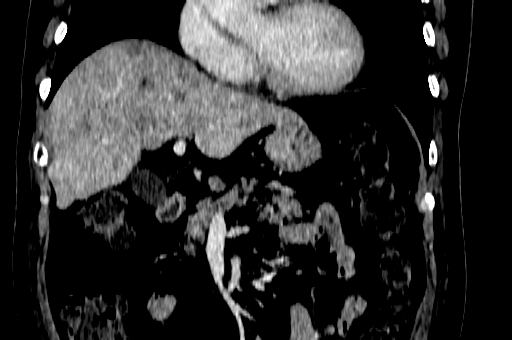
Abdominal CT with intravenous contrast, portal venous phase, coronal reformatted image, liver window.
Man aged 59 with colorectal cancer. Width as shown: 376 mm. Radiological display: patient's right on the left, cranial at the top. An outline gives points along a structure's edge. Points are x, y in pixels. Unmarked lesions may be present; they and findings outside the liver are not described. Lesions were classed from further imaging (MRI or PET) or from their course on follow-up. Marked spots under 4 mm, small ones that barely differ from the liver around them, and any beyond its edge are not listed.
{"findings": "At least four marked liver lesions are seen on this plane. (1) 16 x 13 mm hypoattenuating lesion in the liver, outline (141, 74) (157, 75) (153, 75) (152, 77) (157, 78) (157, 84) (154, 84) (153, 86) (158, 88) (139, 89) (138, 79). (2) 16 x 12 mm mildly hypoattenuating lesion in the right liver lobe, about 65 HU, outline (80, 120) (86, 120) (86, 122) (91, 125) (91, 130) (88, 132) (90, 134) (78, 135) (76, 138) (75, 135) (72, 135) (72, 131) (74, 131) (75, 128) (78, 127) (78, 124) (80, 123) (78, 121). (3) 12 x 8 mm hypoattenuating lesion in the liver, about 50 HU, outline (172, 90) (182, 90) (183, 94) (186, 95) (186, 97) (184, 98) (184, 100) (175, 100) (175, 95). (4) Hypoattenuating lesion, 7 mm, in the right lobe, with the plane passing through its anterior margin, outline (134, 46) (138, 46) (138, 49) (141, 50) (139, 50) (137, 53) (132, 53) (131, 50) (134, 48).", "appearance": "Lesion 1 measures about 50 HU relative to about 75 HU in the background liver.", "impression": "Multiple liver lesions, up to 16 mm here. All are hypoattenuating to the liver.", "outcome": "All of them were malignant."}